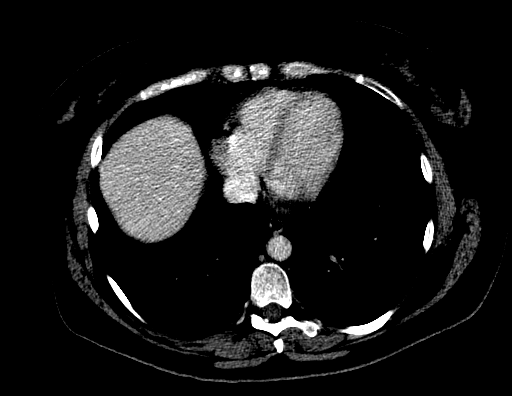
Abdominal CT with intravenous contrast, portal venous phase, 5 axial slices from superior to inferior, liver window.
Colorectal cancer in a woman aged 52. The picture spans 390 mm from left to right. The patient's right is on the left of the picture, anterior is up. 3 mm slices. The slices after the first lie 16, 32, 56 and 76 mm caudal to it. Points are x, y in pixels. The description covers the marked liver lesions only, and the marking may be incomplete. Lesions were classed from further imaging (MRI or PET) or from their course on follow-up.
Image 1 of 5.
No liver lesion is outlined on this slice. The liver measures about 100 HU.
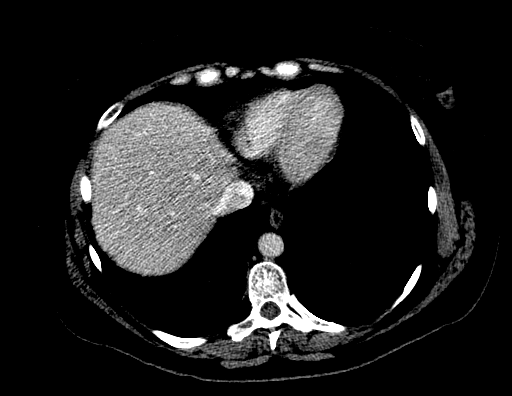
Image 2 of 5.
No liver lesion was outlined on this slice. The liver measures about 100 HU.
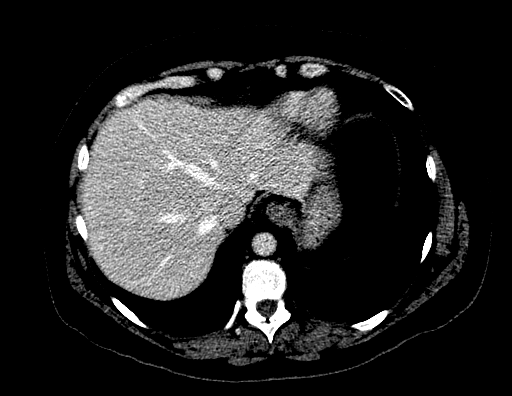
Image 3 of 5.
No liver lesion was outlined on this slice. The liver measures about 105 HU.
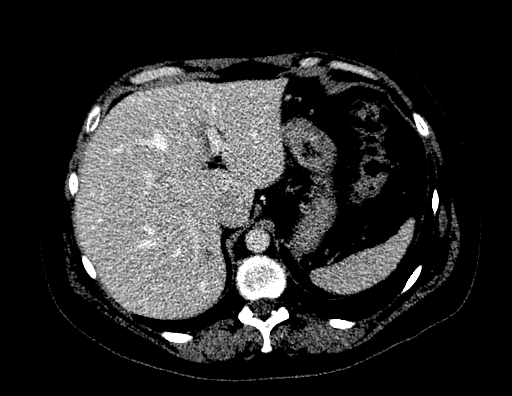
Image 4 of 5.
A hypoattenuating lesion is seen in the liver; it measures about 9 mm on this slice. It is under 1 cm, too small to characterize on CT. Location on the image: (208, 255).
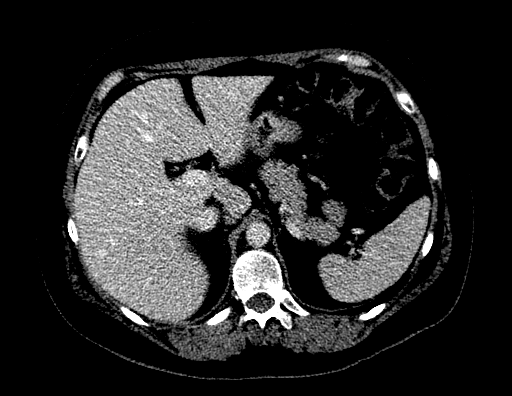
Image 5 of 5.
No liver lesion is outlined on this slice. The liver measures about 105 HU.
IMPRESSION: One liver lesion is marked in the scan.
Outcome: MRI, PET or follow-up imaging showed it to be malignant.